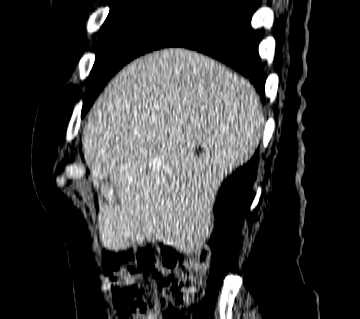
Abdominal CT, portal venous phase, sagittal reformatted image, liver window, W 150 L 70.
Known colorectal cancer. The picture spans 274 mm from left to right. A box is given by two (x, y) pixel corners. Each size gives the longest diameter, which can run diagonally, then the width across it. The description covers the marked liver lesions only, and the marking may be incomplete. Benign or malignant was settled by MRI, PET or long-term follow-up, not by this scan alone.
Liver: Hypoattenuating focal lesion in the right hepatic lobe, about 0.9 cm. It is too small to characterize on this CT alone. Location on the image: (193, 145)-(204, 154).
Summary: Hypoattenuating focal lesion in the right hepatic lobe, up to 0.9 cm here.
Outcome: MRI, PET or follow-up imaging showed it to be benign.